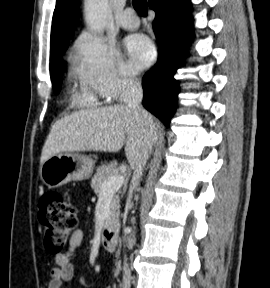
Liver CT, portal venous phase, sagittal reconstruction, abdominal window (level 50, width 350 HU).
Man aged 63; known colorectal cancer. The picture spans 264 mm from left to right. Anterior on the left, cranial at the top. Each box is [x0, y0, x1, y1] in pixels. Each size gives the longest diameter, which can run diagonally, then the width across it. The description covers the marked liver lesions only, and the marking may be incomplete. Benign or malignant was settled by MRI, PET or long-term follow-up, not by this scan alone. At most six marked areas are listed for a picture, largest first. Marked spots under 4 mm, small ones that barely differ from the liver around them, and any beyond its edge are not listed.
- Findings: No liver lesion was outlined on this plane.